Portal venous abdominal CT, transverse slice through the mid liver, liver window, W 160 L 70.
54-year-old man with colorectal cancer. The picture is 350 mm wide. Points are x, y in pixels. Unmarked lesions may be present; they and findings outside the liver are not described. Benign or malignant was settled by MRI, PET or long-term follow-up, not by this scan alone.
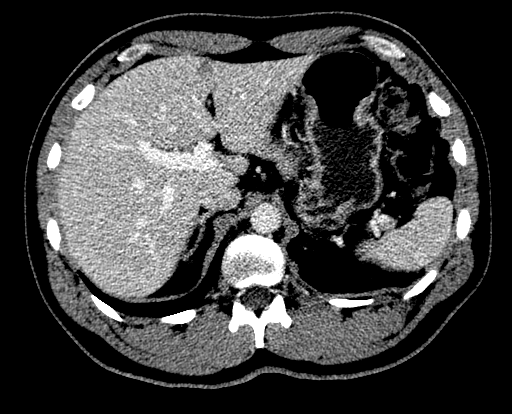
A hypoattenuating lesion is seen in the left lobe; it measures about 1.2 x 1.1 cm on this slice. It has about 25 HU lower attenuation than the background liver (65 versus 90 HU). It lies at (205, 66). It was classed as benign.